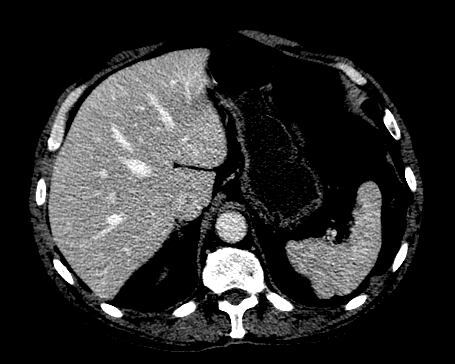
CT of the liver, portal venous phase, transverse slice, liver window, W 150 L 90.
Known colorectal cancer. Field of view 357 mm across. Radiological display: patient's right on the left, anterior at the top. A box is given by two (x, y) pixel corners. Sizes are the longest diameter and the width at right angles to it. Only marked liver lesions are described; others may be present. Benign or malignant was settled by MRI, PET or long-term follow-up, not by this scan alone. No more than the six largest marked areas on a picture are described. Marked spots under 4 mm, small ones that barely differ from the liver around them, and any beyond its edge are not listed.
Findings: No focal liver lesion is marked on this slice. Liver attenuation is about 105 HU.